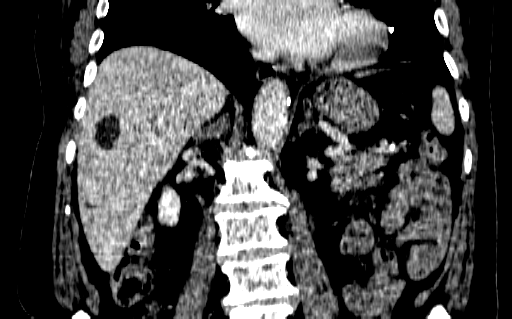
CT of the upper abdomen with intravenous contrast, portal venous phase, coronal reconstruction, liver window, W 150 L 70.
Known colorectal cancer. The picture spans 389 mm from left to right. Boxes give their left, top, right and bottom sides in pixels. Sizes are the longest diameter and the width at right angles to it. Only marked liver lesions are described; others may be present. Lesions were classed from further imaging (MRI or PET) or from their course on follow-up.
- Findings: This plane shows two marked liver lesions. (1) 3.0 x 2.0 cm ovoid markedly hypoattenuating lesion in the right hepatic lobe, within left=95, top=113, right=119, bottom=149. (2) Hypoattenuating lesion, 0.8 x 0.6 cm, in the right hepatic lobe, within left=86, top=200, right=95, bottom=207.
- Appearance: Lesion 1 measures about 10 HU relative to about 95 HU in the background liver. It is well circumscribed.
- Impression: Two liver lesions in the right lobe, the larger 3.0 cm on this plane.
- Outcome: Both were classed as benign on MRI, PET or follow-up.